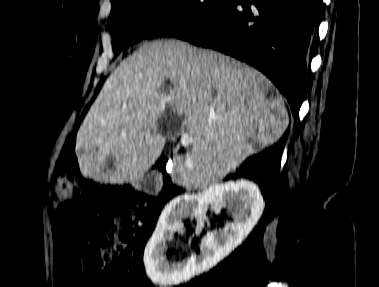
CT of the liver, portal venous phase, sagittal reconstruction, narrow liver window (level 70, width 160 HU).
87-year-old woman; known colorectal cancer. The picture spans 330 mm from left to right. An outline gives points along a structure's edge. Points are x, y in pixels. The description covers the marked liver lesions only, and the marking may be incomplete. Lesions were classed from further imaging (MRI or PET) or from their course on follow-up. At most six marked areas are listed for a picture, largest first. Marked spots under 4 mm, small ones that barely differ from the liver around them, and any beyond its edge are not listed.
FINDINGS: This plane shows at least seven marked liver lesions. (1) Hypoattenuating mass lesion, 31 by 26 mm, mostly in the right hepatic lobe, outline (167, 103) (170, 103) (170, 105) (176, 110) (178, 115) (184, 115) (181, 128) (177, 134) (173, 135) (173, 137) (167, 137) (166, 134) (161, 134) (157, 128) (156, 123) (158, 115) (162, 114). (2) Hypoattenuating focal lesion, 16 by 12 mm, about 45 HU, in the liver, outline (166, 76) (168, 76) (172, 80) (175, 80) (174, 86) (171, 87) (169, 93) (163, 93) (161, 91) (161, 83) (162, 80). (3) 14 by 11 mm hypoattenuating lesion in the liver, about 40 HU, with the plane passing through its right margin, outline (107, 156) (113, 156) (115, 161) (115, 169) (103, 169) (103, 165). (4) 10 by 9 mm hypoattenuating lesion in the right lobe, subcapsular, outline (268, 87) (275, 87) (277, 92) (276, 95) (267, 95). (5) Hypoattenuating focal lesion, 12 by 6 mm, in the right hepatic lobe, outline (249, 138) (253, 138) (254, 140) (259, 142) (259, 146) (255, 148) (253, 142) (250, 141). (6) 7 mm hypoattenuating lesion in the liver, outline (80, 147) (84, 149) (84, 153) (82, 153) (81, 155) (80, 153) (78, 153) (78, 149). Lesion 6 is under 1 cm, too small to characterize on CT. Lesion 1 measures about 30 HU relative to about 80 HU in the background liver.
Conclusion: Multiple liver lesions, up to 31 mm here. All are hypoattenuating to the liver.
Final classification: Malignant: lesions 2, 3, 4, 5 and 6. Benign: lesion 1.